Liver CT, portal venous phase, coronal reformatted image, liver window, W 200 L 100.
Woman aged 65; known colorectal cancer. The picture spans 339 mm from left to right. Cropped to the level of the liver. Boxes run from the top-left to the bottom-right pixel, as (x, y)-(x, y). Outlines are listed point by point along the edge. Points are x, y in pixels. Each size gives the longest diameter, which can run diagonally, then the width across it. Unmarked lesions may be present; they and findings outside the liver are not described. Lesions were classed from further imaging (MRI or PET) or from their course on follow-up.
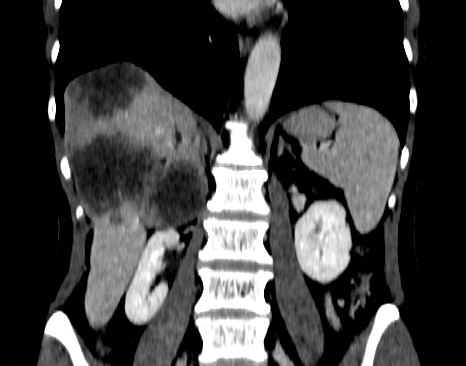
- Findings: This plane shows three marked areas that are joined on neighboring planes. (1) Heterogeneous mass lesion, 10.3 x 6.3 cm, mainly in the right lobe, within (71, 135)-(204, 225). (2) Hypoattenuating mass lesion, 5.4 x 3.9 cm, about 30 HU, in the right liver lobe, extending to the liver capsule, outline (116, 63) (144, 74) (143, 87) (132, 91) (130, 98) (126, 99) (128, 106) (112, 106) (106, 113) (110, 117) (93, 117) (87, 99) (79, 98) (72, 83) (78, 74) (85, 74) (98, 66) (115, 66). (3) 1.0 x 0.6 cm hypoattenuating lesion in the right liver lobe, outline (111, 215) (121, 215) (123, 222) (112, 222).
- Appearance: Part 1 measures mostly 20 to 50 HU, relative to about 95 HU in the adjacent liver.
- Outcome: On further imaging or long-term follow-up, the lesion proved malignant.